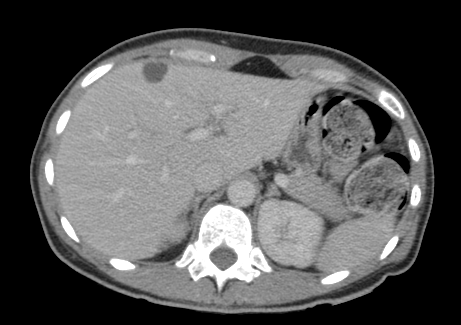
CT of the upper abdomen with intravenous contrast, portal venous phase, three planes through one lesion, abdominal window (level 50, width 400 HU).
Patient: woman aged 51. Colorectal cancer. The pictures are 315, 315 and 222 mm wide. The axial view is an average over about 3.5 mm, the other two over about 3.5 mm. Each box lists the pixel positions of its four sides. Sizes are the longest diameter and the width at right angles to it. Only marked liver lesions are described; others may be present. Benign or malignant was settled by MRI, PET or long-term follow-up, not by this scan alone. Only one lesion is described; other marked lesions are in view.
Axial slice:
This slice shows a hypoattenuating lesion of about 20 by 17 mm in the liver. It has about 90 HU lower attenuation than the background liver (15 versus 105 HU). It is well defined. It lies within left=140, top=59, right=169, bottom=83.
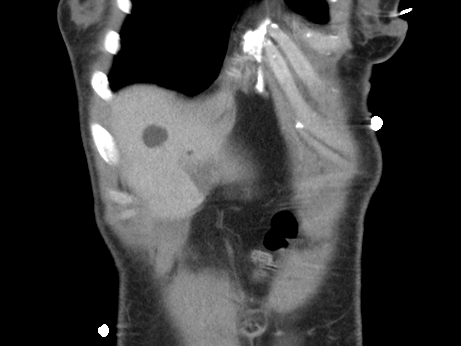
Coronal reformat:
18 by 17 mm. Position: left=142, top=124, right=167, bottom=147.
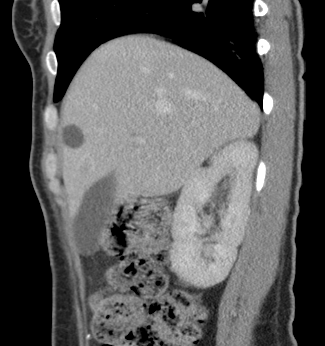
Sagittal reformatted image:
18 by 16 mm. Location on the image: left=61, top=124, right=84, bottom=147.
Summary: The lesion has a longest axial diameter of 21 mm over all slices and a craniocaudal extent of 17 mm; its volume is about 2.7 mL.
Outcome: MRI, PET or follow-up imaging showed it to be benign.